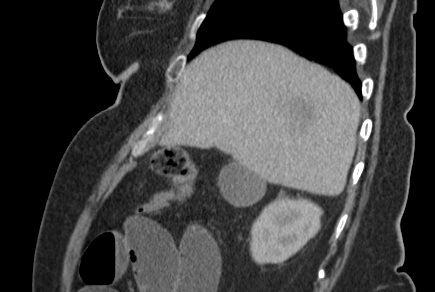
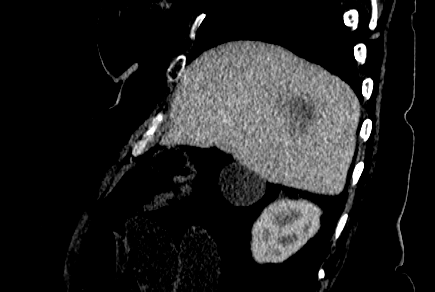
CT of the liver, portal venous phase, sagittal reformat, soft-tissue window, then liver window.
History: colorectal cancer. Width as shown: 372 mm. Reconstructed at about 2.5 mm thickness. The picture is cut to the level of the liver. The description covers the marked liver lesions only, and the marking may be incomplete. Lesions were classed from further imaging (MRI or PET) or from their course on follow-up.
FINDINGS: Round hypoattenuating mass in the right hepatic lobe, about 34 x 31 mm. It measures about 60 HU relative to about 85 HU in the background liver.
Summary: Round hypoattenuating mass in the right hepatic lobe, up to 34 mm here.
Outcome: MRI, PET or follow-up imaging showed it to be benign.